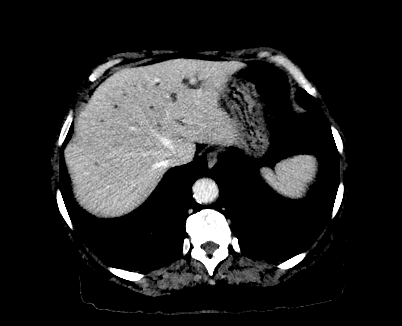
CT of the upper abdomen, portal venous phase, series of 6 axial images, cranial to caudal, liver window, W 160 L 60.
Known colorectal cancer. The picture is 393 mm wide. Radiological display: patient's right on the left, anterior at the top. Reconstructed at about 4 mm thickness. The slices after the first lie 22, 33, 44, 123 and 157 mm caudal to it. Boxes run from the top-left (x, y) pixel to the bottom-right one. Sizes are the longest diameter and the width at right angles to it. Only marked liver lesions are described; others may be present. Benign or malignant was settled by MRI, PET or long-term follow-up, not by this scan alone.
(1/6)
No liver lesion is outlined on this slice. The liver measures about 85 HU.
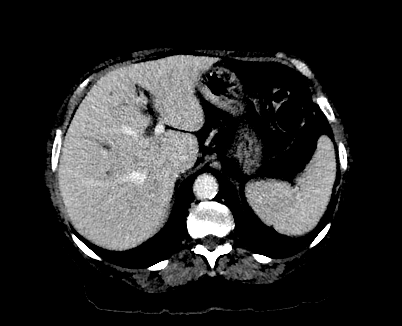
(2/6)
Mildly hypoattenuating lesion in the liver, about 25 x 12 mm. This slice passes through the superior margin of the lesion. Its attenuation is about 75 HU; the background liver is about 85 HU. It lies within (147, 167) to (160, 191).
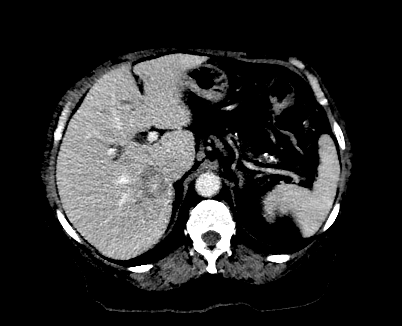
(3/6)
A heterogeneous mass lesion is seen in the liver; it measures about 36 x 28 mm on this slice. Most of it measures between 55 and 80 HU, relative to about 80 HU in the background liver. Its bounding box is (141, 165) to (170, 198).
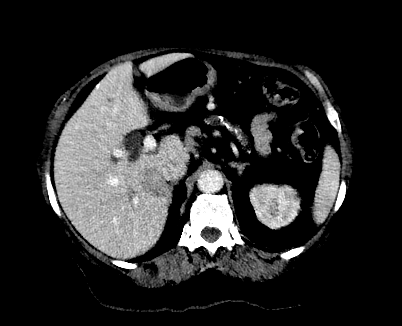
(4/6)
This slice shows a mildly hypoattenuating lesion of about 32 x 20 mm in the liver. It measures about 70 HU relative to about 85 HU in the background liver. It lies within (143, 169) to (169, 196).
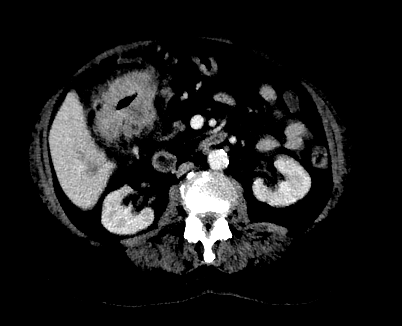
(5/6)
This slice shows a hypoattenuating lesion of about 12 x 10 mm in the right liver lobe. It measures about 55 HU relative to about 85 HU in the background liver. Its bounding box is (87, 165) to (98, 174).
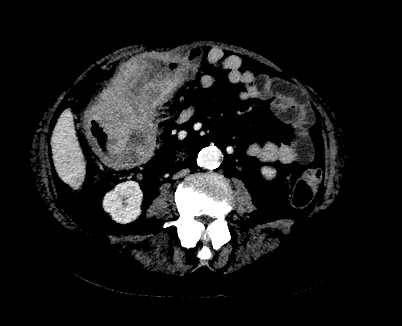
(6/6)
A hypoattenuating lesion is seen in the right lobe; it measures about 7 x 5 mm on this slice. This is a slice through the inferior margin of the lesion. Position: (75, 178) to (81, 182).
IMPRESSION: These slices show three marked liver lesions. The largest has a longest axial diameter of 36 mm over all slices and a craniocaudal extent of 36 mm; its volume is about 15 mL.
Outcome: All of them were classed as benign on MRI, PET or follow-up.